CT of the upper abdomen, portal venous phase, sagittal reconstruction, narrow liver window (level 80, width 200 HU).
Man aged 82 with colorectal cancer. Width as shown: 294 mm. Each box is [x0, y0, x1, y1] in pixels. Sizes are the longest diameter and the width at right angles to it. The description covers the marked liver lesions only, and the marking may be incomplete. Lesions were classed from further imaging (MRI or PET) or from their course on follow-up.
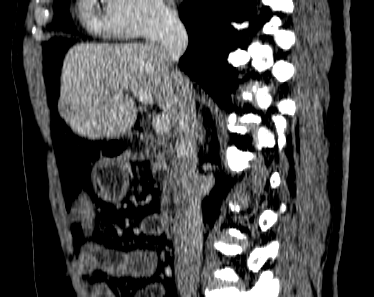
Liver: Hypoattenuating focal lesion in the left liver lobe, subcapsular, about 22 x 10 mm. It measures about 75 HU relative to about 95 HU in the background liver. It lies within [58, 102, 86, 113].
Summary: Hypoattenuating focal lesion in the left liver lobe, up to 22 mm here.
Final class: Benign.